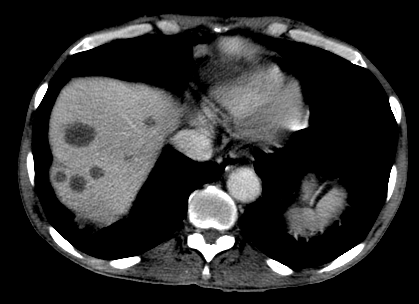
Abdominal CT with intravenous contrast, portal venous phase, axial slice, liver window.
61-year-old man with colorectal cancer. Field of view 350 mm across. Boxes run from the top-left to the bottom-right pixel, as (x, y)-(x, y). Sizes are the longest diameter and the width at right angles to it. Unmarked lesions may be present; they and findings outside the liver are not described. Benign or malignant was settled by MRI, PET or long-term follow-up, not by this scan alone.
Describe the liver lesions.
Five focal liver lesions are marked on this slice.
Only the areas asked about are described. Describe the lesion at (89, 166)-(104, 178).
Hypoattenuating lesion in the right lobe, about 13 x 11 mm. Its attenuation is about 40 HU; the background liver is about 95 HU. It proved malignant.
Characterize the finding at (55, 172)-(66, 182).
Hypoattenuating focal lesion in the right liver lobe, about 9 mm. It is too small to characterize. It was classed as malignant on MRI, PET or follow-up.
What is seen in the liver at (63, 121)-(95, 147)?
Hypoattenuating focal lesion in the right liver lobe, about 28 x 23 mm. Its attenuation is about 30 HU; the background liver is about 90 HU. Its margin is well defined. It proved malignant.